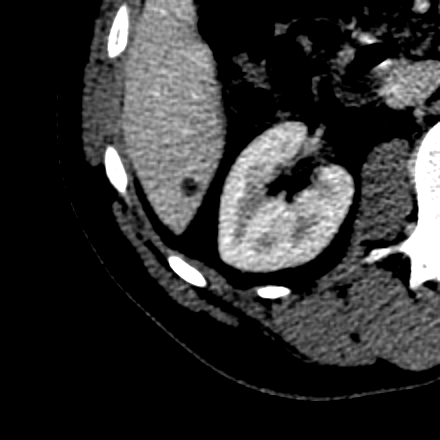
Abdominal CT with intravenous contrast, portal venous phase, magnified axial image through the inferior part of the liver, liver window.
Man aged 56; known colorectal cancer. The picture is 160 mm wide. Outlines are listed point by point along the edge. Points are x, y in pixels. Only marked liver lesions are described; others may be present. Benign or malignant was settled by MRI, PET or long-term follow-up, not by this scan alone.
FINDINGS: Hypoattenuating lesion in the right hepatic lobe, in its inferior part, posteriorly, about 8 mm. It is under 1 cm, too small to characterize on CT. Its edge follows 186,176 195,178 201,186 201,191 195,197 186,197 180,189 182,178.
IMPRESSION: Hypoattenuating lesion in the right hepatic lobe, 8 mm on this slice.
Outcome: MRI, PET or follow-up imaging showed it to be benign.